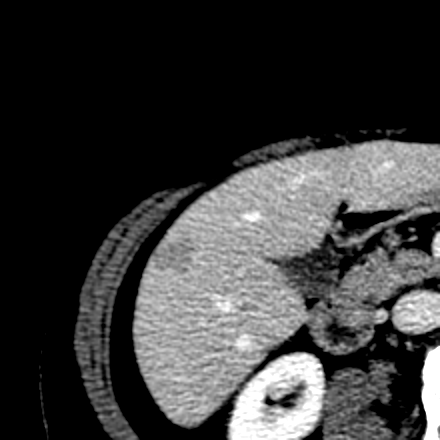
CT of the liver, portal venous phase, enlarged axial view, liver window, W 160 L 80.
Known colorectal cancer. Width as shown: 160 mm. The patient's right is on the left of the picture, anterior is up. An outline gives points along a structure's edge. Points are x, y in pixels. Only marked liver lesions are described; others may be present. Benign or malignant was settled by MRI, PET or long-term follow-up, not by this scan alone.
An oval hypoattenuating focal lesion is seen in the right hepatic lobe; it measures about 16 by 11 mm on this slice. It has about 20 HU lower attenuation than the background liver (85 versus 105 HU). Outline: 176,240 189,240 193,246 191,263 187,269 176,271 169,267 156,267 156,256. It was classed as malignant.